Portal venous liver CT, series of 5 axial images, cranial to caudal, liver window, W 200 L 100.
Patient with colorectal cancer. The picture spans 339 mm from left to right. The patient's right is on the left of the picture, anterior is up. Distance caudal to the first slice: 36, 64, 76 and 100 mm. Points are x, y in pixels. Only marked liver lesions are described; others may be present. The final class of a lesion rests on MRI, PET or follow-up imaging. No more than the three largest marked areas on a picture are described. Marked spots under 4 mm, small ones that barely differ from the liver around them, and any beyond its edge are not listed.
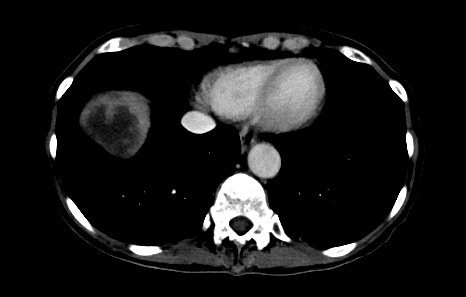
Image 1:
This slice shows a hypoattenuating mass lesion of about 4.6 x 3.6 cm in the right hepatic lobe, subcapsular. This slice passes through the superior margin of the lesion. Its attenuation is about 25 HU; the background liver is about 125 HU. It proved malignant.
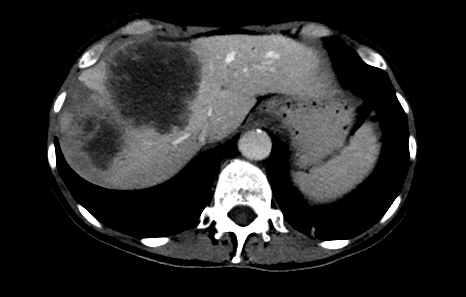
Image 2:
One marked liver lesion is cut in two separate parts on this slice. (1) 7.3 x 7.2 cm round heterogeneous mass in the liver, at (154, 85). (2) Hypoattenuating mass lesion, 3.4 x 2.8 cm, in the right liver lobe, at (105, 139). Most of part 1 measures between 20 and 45 HU, relative to about 105 HU in the background liver. The lesion proved to be malignant.
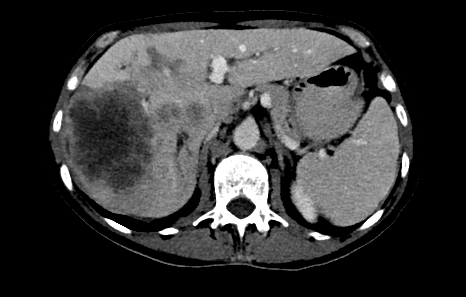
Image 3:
This slice shows four marked areas that merge with one another outside it. (1) Heterogeneous mass lesion, 7.4 x 6.5 cm, in the right lobe, at (113, 140). (2) Hypoattenuating focal lesion, 1.6 x 1.0 cm, in the right hepatic lobe, at (163, 114). (3) Round hypoattenuating focal lesion, 1.1 x 1.1 cm, in the liver, at (194, 110). Most of area 1 measures between 25 and 55 HU, relative to about 90 HU in the adjacent liver. All of them proved malignant.
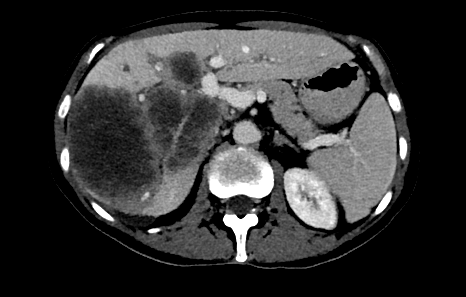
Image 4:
This slice shows a heterogeneous lesion of about 12.4 x 9.4 cm mostly in the right hepatic lobe. Most of it measures between 25 and 60 HU, relative to about 110 HU in the background liver. It proved to be malignant.
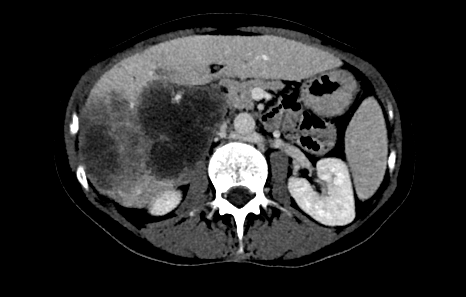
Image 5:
A heterogeneous lesion is seen mostly in the right hepatic lobe; it measures about 11.9 x 7.9 cm on this slice. Its attenuation varies from about 20 to 60 HU, relative to about 100 HU in the adjacent liver. Its center has lower attenuation than its periphery. It proved malignant.
Impression: Partly confluent liver lesions in the right lobe. Across all its slices, the largest connected area extends 11.7 cm transverse, 11.8 cm anteroposterior and 14.2 cm craniocaudal, with a volume of about 540 mL.
Outcome: It proved malignant.